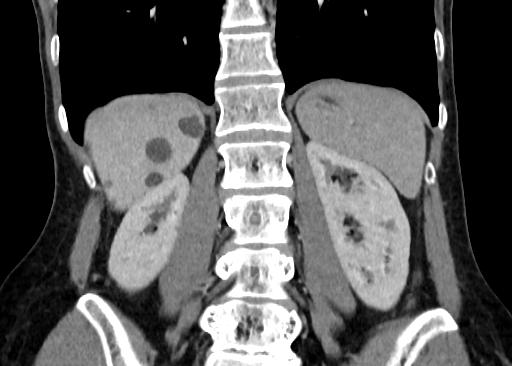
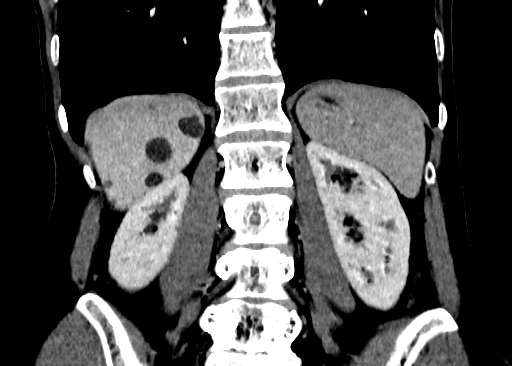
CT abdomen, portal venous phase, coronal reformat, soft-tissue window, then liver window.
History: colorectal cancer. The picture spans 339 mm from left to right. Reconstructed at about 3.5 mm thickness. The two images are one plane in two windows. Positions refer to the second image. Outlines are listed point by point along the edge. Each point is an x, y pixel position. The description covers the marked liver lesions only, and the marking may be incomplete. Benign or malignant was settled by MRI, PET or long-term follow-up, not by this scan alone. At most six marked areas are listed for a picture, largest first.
FINDINGS: This plane shows four marked liver lesions. (1) Rounded markedly hypoattenuating lesion, 1.8 x 1.6 cm, in the right lobe, outline 156,136 162,136 170,141 172,149 170,157 152,158 146,153 146,145 148,141. (2) 1.7 x 1.6 cm round markedly hypoattenuating focal lesion in the liver, subcapsular, about 15 HU, outline 186,114 199,114 202,121 202,128 198,137 191,137 190,135 183,133 179,128 179,120 180,118 184,118. (3) Markedly hypoattenuating focal lesion, 1.2 x 0.9 cm, about 10 HU, in the right lobe, outline 152,172 161,174 161,180 160,182 157,182 155,186 147,186 146,178. (4) Hypoattenuating lesion, 0.6 x 0.3 cm, in the right liver lobe, subcapsular, with the plane passing through its posterior margin, outline 112,199 115,201 115,206 112,206. Lesion 1's attenuation is about 10 HU; the background liver is about 105 HU. It is well circumscribed.
Conclusion: Multiple liver lesions, up to 1.8 cm here. All are hypoattenuating to the liver.
Final class: All of them were benign.